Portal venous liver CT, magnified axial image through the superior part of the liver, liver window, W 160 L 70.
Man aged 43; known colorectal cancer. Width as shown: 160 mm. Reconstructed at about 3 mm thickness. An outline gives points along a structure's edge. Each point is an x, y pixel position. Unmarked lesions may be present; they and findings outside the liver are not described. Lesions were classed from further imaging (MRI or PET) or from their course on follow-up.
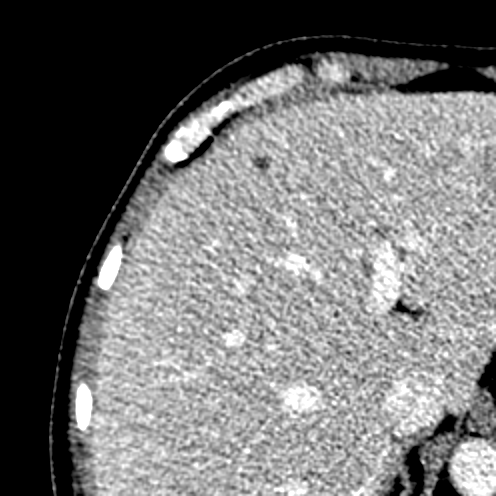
- Findings: Hypoattenuating lesion in the liver, about 0.6 cm.
- Appearance: It is too small to characterize on this CT alone.
- Position: Its outline runs through 264,152 269,154 269,165 260,171 254,167 252,160.
- Impression: Hypoattenuating lesion in the liver, up to 0.6 cm here.
- Outcome: MRI, PET or follow-up imaging showed it to be benign.